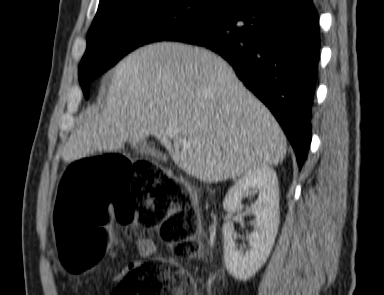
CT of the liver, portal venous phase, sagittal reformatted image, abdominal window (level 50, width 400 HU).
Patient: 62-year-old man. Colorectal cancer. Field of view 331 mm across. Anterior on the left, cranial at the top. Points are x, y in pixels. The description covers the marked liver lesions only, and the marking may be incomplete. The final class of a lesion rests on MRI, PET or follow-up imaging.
No focal liver lesion is marked on this plane.